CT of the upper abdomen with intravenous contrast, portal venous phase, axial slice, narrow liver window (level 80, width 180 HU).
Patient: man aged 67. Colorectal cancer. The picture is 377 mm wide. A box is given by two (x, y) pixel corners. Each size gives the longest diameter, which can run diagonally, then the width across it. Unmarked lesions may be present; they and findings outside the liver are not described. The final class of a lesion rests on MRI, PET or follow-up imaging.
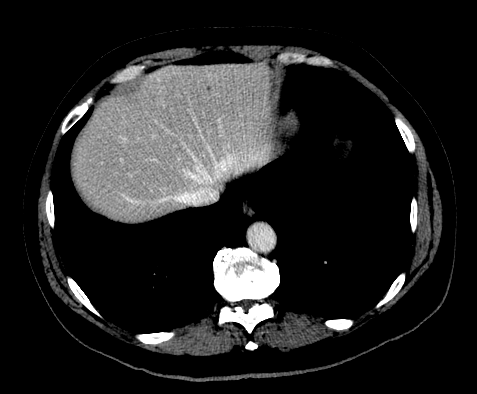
Hypoattenuating lesion in the left lobe, about 4 mm. It is too small to characterize. Its bounding box is (207, 86)-(211, 90). It was classed as benign on MRI, PET or follow-up.